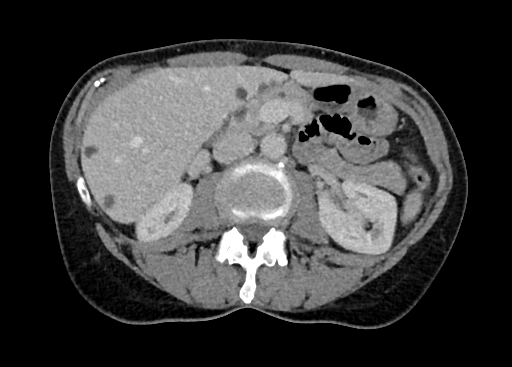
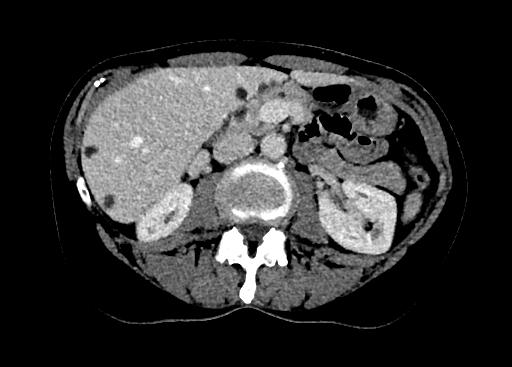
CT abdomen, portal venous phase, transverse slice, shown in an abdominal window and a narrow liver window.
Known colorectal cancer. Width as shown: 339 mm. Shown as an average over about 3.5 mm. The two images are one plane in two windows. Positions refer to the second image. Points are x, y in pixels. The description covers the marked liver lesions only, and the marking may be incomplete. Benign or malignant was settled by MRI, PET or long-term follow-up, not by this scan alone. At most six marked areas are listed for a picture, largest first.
FINDINGS: Four focal liver lesions are marked on this slice. (1) Hypoattenuating lesion, 8 mm, in the right liver lobe, at (89, 150). (2) 12 x 5 mm hypoattenuating focal lesion in the left hepatic lobe, with the slice passing through its inferior margin, at (264, 85). (3) Hypoattenuating focal lesion, 8 x 6 mm, in the right lobe, posteriorly, with the slice passing through its inferior margin, at (108, 200). (4) Hypoattenuating lesion, 8 mm, in the liver, at (241, 92). Lesion 1 is under 1 cm, too small to characterize on CT.
Conclusion: Multiple liver lesions in both lobes, up to 12 mm here. All are hypoattenuating to the liver.
Outcome: All of them proved benign.